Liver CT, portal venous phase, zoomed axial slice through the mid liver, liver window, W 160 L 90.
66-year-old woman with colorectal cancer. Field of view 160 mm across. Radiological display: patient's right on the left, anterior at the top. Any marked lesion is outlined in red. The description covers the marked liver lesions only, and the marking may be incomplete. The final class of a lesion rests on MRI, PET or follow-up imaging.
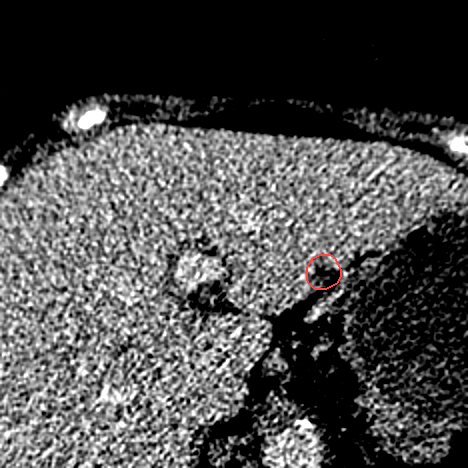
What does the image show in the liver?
A hypoattenuating focal lesion is seen in the left hepatic lobe; it measures about 9 mm on this slice.
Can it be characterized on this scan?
It is under 1 cm, too small to characterize on CT.
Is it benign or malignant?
On further imaging or long-term follow-up, it proved benign.